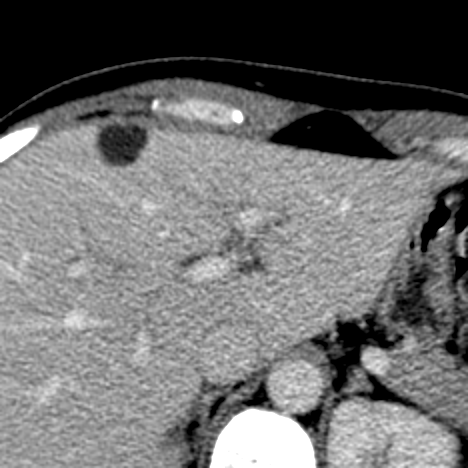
Portal venous abdominal CT, magnified axial image, liver window, W 200 L 80.
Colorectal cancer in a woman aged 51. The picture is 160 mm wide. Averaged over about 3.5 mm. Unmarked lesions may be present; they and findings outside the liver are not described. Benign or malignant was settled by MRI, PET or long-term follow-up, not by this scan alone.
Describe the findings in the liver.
This slice shows a round hypoattenuating lesion of about 20 x 17 mm in the liver.
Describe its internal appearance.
It has about 90 HU lower attenuation than the background liver (15 versus 105 HU). Its margin is well defined.
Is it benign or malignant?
Benign.